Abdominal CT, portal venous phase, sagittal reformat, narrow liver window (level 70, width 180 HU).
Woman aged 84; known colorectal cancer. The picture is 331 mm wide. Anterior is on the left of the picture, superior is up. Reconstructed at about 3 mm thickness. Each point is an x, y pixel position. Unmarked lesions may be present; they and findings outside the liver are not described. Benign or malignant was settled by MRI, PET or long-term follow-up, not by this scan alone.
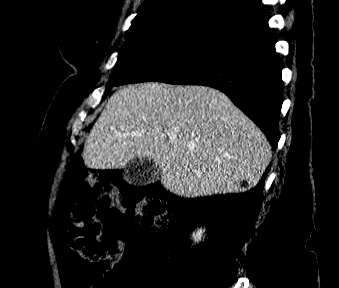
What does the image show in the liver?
There is a markedly hypoattenuating focal lesion in the right hepatic lobe, in its inferior part, posteriorly, measuring about 1.3 x 0.9 cm.
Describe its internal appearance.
It has about 90 HU lower attenuation than the background liver (-5 versus 85 HU). It is well circumscribed.
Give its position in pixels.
Location on the image: (243, 183).
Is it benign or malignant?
MRI, PET or follow-up imaging showed it to be benign.